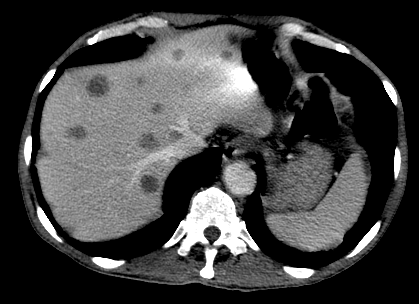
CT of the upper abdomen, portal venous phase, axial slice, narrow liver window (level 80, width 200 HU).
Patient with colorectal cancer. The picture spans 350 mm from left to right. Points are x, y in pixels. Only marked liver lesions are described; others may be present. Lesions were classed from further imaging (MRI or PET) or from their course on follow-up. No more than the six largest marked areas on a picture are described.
Nine focal liver lesions are marked on this slice. (1) Hypoattenuating lesion, 2.1 x 2.0 cm, in the right lobe, at (98, 87). (2) 1.7 x 1.5 cm rounded hypoattenuating lesion in the right lobe, with the slice passing through its superior margin, at (147, 142). (3) 1.6 x 1.4 cm hypoattenuating lesion in the right hepatic lobe, at (149, 184). (4) 1.5 x 1.0 cm oval hypoattenuating focal lesion in the right lobe, with the slice passing through its inferior margin, at (78, 132). (5) Hypoattenuating focal lesion, 1.1 x 1.1 cm, in the left lobe, at (179, 53). (6) 1.3 x 0.9 cm ovoid hypoattenuating focal lesion in the liver, at (174, 135). Lesion 1's attenuation is about 45 HU; the background liver is about 90 HU. All of them were classed as malignant on MRI, PET or follow-up.